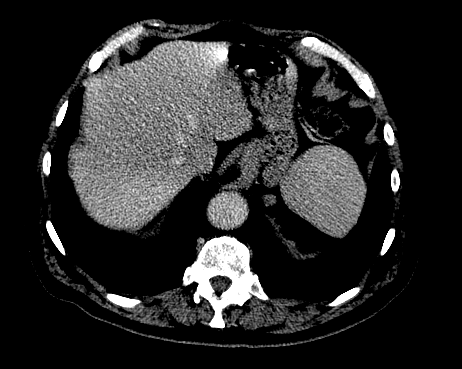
CT abdomen, contrast-enhanced, 4 axial slices from superior to inferior, liver window.
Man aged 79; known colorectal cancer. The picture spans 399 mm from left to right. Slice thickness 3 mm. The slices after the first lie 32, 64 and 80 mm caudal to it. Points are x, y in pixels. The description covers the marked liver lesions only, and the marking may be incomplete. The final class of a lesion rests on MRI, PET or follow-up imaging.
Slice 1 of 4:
No focal liver lesion is marked on this slice.
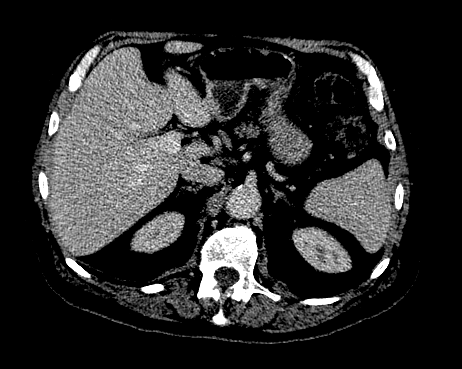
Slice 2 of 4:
No focal liver lesion is marked on this slice.
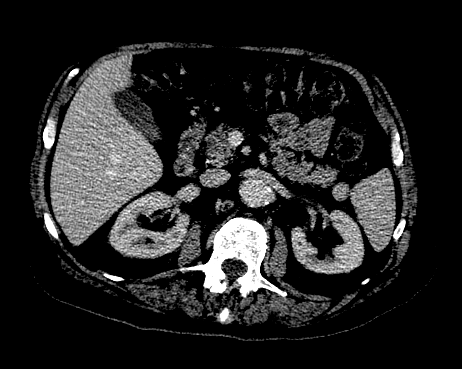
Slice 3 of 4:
No focal liver lesion is marked on this slice.
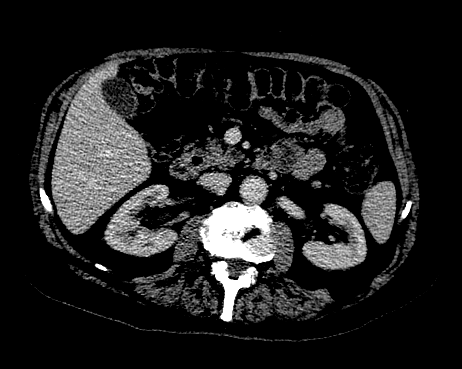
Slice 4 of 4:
No liver lesion is outlined on this slice.
IMPRESSION: No liver lesion was marked on any slice.